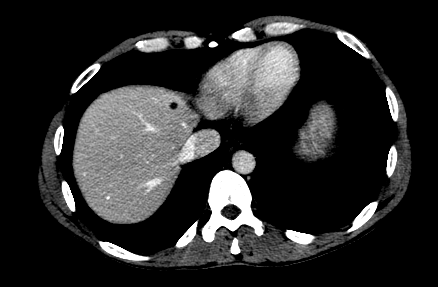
Portal venous CT of the liver, axial slice, liver window, W 160 L 90.
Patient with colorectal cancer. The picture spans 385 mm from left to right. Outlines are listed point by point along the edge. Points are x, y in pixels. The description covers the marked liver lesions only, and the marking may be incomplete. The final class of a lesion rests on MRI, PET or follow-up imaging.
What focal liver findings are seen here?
This slice shows a hypoattenuating focal lesion of about 9 mm in the liver.
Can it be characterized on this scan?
It is too small to characterize.
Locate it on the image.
Outline: 171,102 174,102 177,104 176,109 172,110 169,108 168,105.
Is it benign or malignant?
MRI, PET or follow-up imaging showed it to be benign.